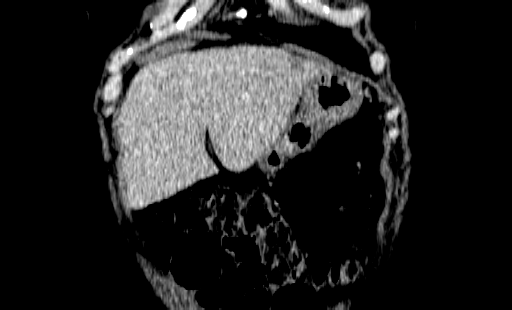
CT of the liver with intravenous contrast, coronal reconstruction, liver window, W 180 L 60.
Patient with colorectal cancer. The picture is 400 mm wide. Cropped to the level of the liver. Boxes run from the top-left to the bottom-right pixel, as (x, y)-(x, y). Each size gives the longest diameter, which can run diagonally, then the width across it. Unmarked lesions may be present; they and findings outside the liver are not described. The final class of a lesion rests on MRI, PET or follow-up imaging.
Findings: A hypoattenuating lesion is seen in the left lobe; it measures about 1.6 x 1.3 cm on this plane. It measures about 60 HU relative to about 80 HU in the background liver. It lies within (288, 56)-(308, 71).
Impression: Hypoattenuating lesion in the left lobe, 1.6 cm on this plane.
Outcome: MRI, PET or follow-up imaging showed it to be malignant.